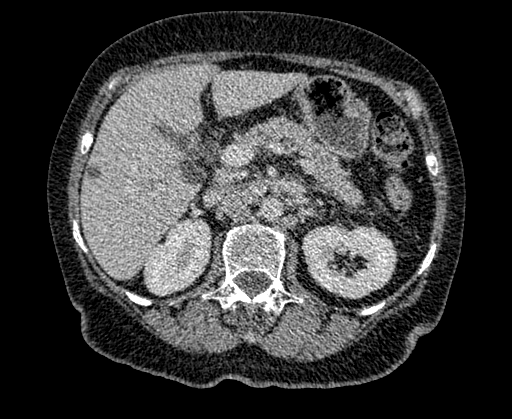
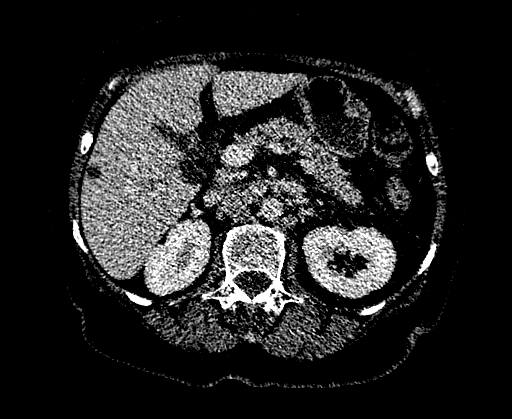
CT of the upper abdomen with intravenous contrast, portal venous phase, axial image, shown in an abdominal window and a narrow liver window.
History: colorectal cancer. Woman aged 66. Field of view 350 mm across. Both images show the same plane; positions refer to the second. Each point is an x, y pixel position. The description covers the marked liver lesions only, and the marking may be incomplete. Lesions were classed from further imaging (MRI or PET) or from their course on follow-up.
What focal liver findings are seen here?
This slice shows two marked liver lesions. (1) 16 by 13 mm markedly hypoattenuating lesion in the liver, subcapsular, at (191, 174). (2) Round markedly hypoattenuating lesion, 10 by 9 mm, about 15 HU, in the right hepatic lobe, inferiorly, at (93, 171).
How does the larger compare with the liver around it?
Lesion 1 measures about 10 HU relative to about 90 HU in the background liver.
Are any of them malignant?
Both proved benign.